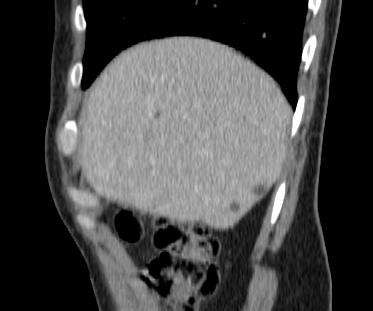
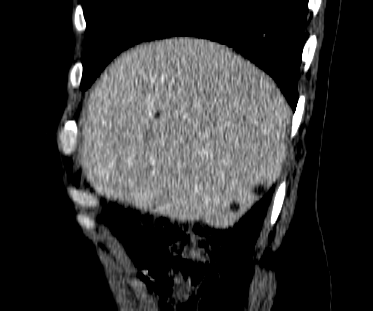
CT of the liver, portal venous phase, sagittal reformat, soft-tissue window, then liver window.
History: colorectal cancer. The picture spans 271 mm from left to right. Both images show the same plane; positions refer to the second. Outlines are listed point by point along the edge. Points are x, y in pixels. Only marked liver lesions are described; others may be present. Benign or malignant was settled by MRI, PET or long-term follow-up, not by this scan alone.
Findings: Three focal liver lesions are marked on this plane. (1) 12 x 9 mm oval hypoattenuating focal lesion in the right liver lobe, inferiorly, posteriorly, subcapsular, outline (257, 182) (265, 182) (267, 184) (261, 194) (256, 194) (255, 192) (253, 192) (253, 184) (256, 184). (2) Hypoattenuating lesion, 8 mm, in the right liver lobe, in its inferior part, posteriorly, outline (233, 201) (237, 201) (237, 203) (239, 204) (239, 208) (237, 208) (236, 211) (233, 211) (233, 209) (230, 208) (229, 205) (232, 204). (3) 8 x 6 mm hypoattenuating lesion in the right lobe, outline (154, 110) (159, 110) (159, 117) (151, 117). Lesions 2 and 3 are too small to characterize. Lesion 1's attenuation is about 25 HU; the background liver is about 105 HU.
IMPRESSION: Multiple liver lesions in the right lobe, up to 12 mm here. All are hypoattenuating to the liver.
Final class: All of them were benign.